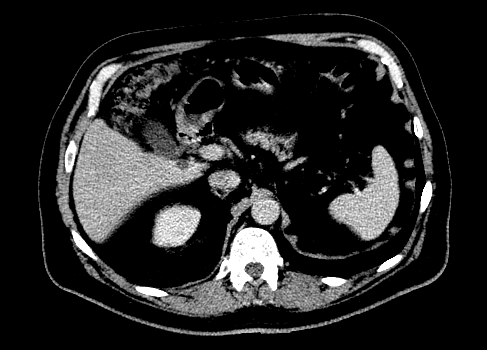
CT abdomen, three planes through one lesion, liver window.
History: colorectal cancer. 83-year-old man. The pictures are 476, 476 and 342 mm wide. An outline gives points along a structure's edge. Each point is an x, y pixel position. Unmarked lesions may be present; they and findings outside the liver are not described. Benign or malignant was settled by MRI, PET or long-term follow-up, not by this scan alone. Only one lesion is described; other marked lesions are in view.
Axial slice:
A hypoattenuating lesion is seen in the right hepatic lobe, in its inferior part, subcapsular; it measures about 13 by 10 mm on this slice. It measures about 20 HU relative to about 75 HU in the background liver. Its edge follows 179,160 183,160 187,162 186,163 187,164 183,169 178,168 174,163.
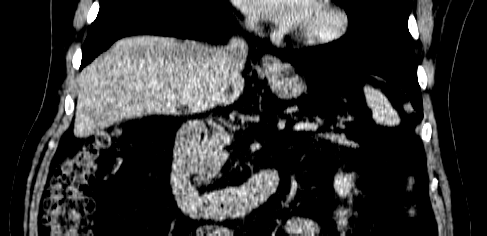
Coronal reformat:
13 by 10 mm. Its edge follows 177,104 186,104 187,105 186,106 187,112 177,112 175,110 175,107 177,106.
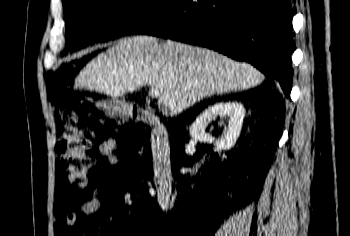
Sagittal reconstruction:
11 by 9 mm. Outline: 161,104 166,104 167,108 170,111 169,112 161,112 159,107 161,106.
Summary: The lesion has a longest axial diameter of 13 mm over all slices and a craniocaudal extent of 8 mm; its volume is about 0.61 mL.
Final classification: It proved benign.